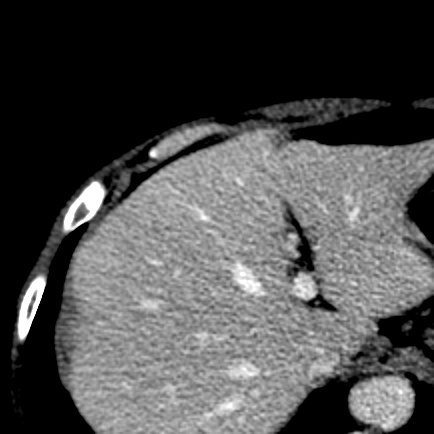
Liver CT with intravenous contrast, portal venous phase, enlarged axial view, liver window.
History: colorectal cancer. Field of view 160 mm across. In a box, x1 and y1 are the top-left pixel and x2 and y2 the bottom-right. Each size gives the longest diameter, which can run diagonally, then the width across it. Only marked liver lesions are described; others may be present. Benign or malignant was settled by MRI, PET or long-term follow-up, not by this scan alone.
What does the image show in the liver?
This slice shows a hypoattenuating lesion of about 8 mm in the left hepatic lobe.
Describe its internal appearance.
It is under 1 cm, too small to characterize on CT.
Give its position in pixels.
Location on the image: x1=270 y1=128 x2=291 y2=149.
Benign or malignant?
On further imaging or long-term follow-up, it proved benign.